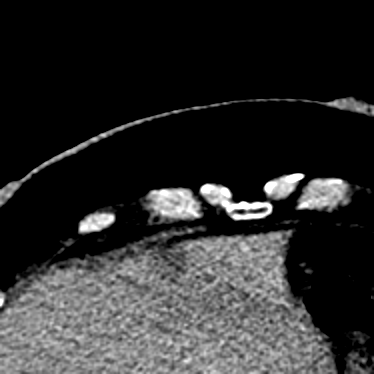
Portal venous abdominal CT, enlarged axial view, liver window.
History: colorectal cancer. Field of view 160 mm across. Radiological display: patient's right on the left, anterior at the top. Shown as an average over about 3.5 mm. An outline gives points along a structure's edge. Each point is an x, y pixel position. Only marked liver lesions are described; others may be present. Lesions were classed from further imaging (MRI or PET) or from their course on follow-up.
FINDINGS: A hypoattenuating lesion is seen in the liver; it measures about 1.4 x 1.3 cm on this slice. It has about 25 HU lower attenuation than the background liver (55 versus 80 HU). Its edge follows 164,248 181,248 187,252 189,265 183,275 173,279 164,275 160,263 160,254.
Conclusion: Hypoattenuating lesion in the liver, 1.4 cm on this slice.
Outcome: MRI, PET or follow-up imaging showed it to be benign.